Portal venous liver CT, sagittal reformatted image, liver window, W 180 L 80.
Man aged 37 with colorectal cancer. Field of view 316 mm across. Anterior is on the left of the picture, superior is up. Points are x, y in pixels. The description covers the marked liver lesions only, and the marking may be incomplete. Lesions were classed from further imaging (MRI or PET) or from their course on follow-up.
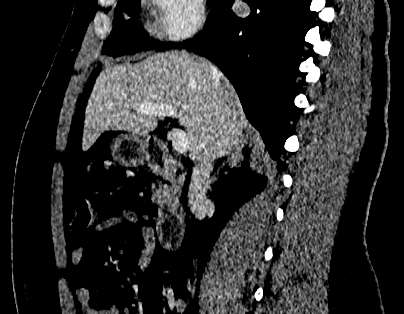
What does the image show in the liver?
No liver lesion is outlined on this plane.